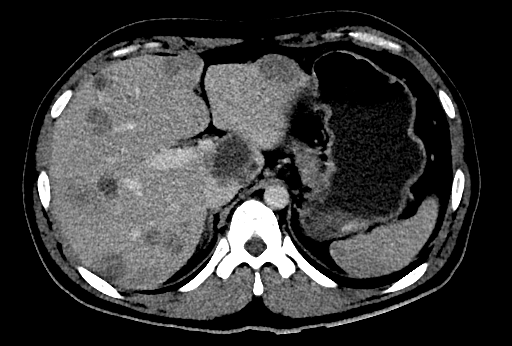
Abdominal CT with intravenous contrast, portal venous phase, axial, coronal and sagittal views through a lesion, liver window, W 200 L 80.
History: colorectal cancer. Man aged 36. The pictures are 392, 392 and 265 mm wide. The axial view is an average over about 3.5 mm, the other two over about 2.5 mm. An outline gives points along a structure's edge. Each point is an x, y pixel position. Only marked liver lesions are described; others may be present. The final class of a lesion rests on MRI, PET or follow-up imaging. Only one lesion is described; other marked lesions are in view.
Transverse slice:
A rounded heterogeneous lesion is seen in the liver; it measures about 38 x 34 mm on this slice. Its attenuation varies from about 25 to 50 HU, relative to about 90 HU in the background liver. Its outline runs through 234,136 248,143 252,153 252,158 258,167 249,180 245,182 240,181 238,178 232,177 230,180 223,183 214,174 213,169 216,163 217,155 220,149 222,148 224,141.
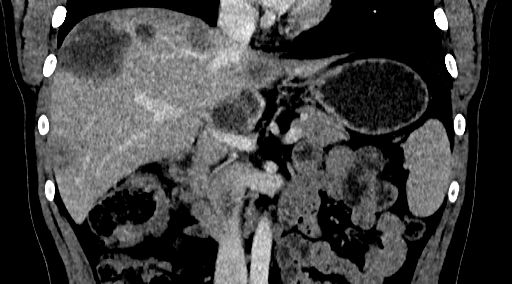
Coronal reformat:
38 x 30 mm. Outline: 242,89 250,89 251,91 253,91 259,102 258,109 247,128 225,128 223,124 218,124 215,118 215,107 217,106 217,103 222,101 222,99 238,96.
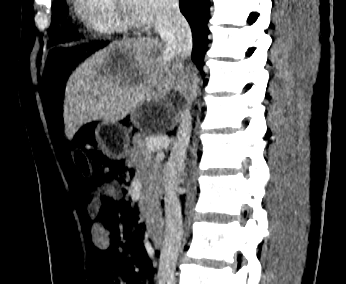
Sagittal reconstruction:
42 x 28 mm. Outline: 170,89 177,89 184,97 184,104 182,109 179,109 177,111 173,124 169,128 161,129 160,132 153,132 152,129 143,128 135,118 135,114 138,107 144,102 149,102 150,99 158,99 159,97 164,97.
Summary: Over all its slices, the lesion spans 37 mm transverse, 39 mm anteroposterior and 34 mm craniocaudal, volume about 18 mL.
Result of further work-up: Malignant.